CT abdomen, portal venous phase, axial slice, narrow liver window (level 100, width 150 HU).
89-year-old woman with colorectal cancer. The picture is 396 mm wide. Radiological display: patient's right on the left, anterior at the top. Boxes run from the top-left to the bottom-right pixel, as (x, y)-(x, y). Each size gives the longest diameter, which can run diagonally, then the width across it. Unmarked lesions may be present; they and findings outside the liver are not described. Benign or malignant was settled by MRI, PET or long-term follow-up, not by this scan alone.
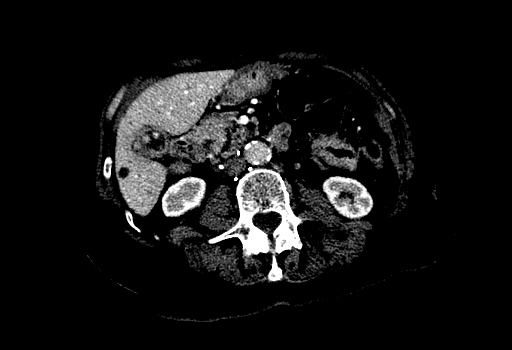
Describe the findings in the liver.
A hypoattenuating lesion is seen in the right liver lobe, inferiorly; it measures about 10 x 8 mm on this slice.
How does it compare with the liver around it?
It measures about 20 HU relative to about 115 HU in the background liver. It is well circumscribed.
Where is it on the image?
Position: (118, 167)-(129, 178).
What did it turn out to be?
Benign.